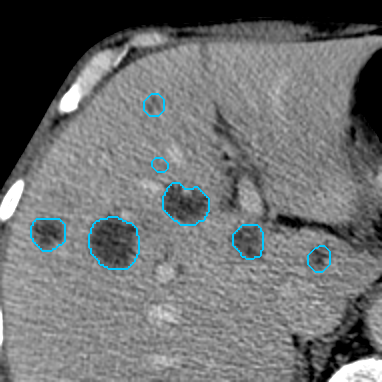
CT of the liver with intravenous contrast, portal venous phase, enlarged axial view, liver window, W 200 L 80.
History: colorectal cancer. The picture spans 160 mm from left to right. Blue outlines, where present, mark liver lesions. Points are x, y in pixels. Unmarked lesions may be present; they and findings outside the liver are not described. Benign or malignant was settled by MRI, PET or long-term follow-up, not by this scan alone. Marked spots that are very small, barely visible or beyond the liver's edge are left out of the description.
{"findings": "At least five marked liver lesions are seen on this slice. (1) 2.2 x 2.0 cm round hypoattenuating lesion in the right lobe, at (114, 243). (2) 2.0 x 1.5 cm hypoattenuating lesion in the right hepatic lobe, about 35 HU, at (187, 206). (3) 1.4 x 1.3 cm rounded hypoattenuating focal lesion in the right hepatic lobe, about 35 HU, at (47, 234). (4) 1.4 x 1.2 cm hypoattenuating lesion in the liver, about 45 HU, at (248, 239). (5) 0.8 x 0.6 cm hypoattenuating lesion in the liver, at (319, 259).", "appearance": "Lesion 1 measures about 35 HU relative to about 90 HU in the background liver. It is well defined.", "impression": "Multiple liver lesions, up to 2.2 cm here. All are hypoattenuating to the liver.", "outcome": "All of them were malignant."}